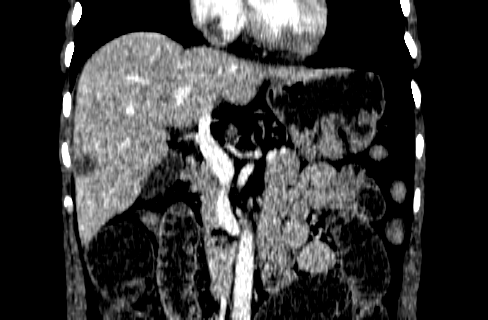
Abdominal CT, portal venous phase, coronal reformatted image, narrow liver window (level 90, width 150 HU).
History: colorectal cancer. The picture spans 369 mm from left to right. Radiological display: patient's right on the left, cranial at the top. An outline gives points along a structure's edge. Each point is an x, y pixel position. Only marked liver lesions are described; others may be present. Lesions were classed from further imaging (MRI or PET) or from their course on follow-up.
Rounded hypoattenuating lesion in the right hepatic lobe, about 18 by 17 mm. It measures about 60 HU relative to about 105 HU in the background liver. Its outline runs through 84,151 92,153 92,155 97,161 97,166 93,174 77,174 75,168 75,161 77,156 79,156 80,153 83,153. It was classed as malignant.